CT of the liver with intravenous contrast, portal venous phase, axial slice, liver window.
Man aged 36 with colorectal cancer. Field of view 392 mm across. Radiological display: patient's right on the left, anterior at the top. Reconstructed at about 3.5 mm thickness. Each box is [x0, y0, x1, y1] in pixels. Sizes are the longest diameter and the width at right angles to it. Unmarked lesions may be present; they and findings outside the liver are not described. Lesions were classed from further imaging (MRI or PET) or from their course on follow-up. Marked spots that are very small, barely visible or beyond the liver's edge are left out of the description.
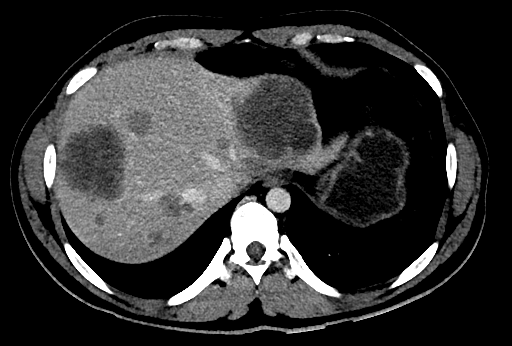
{"findings": "At least six marked liver lesions are seen on this slice. (1) Heterogeneous mass, 76 x 73 mm, in the liver, extending to the liver capsule, within [232, 76, 318, 169]. (2) 58 x 55 mm hypoattenuating mass in the right liver lobe, about 35 HU, within [60, 125, 122, 198]. (3) 19 x 18 mm hypoattenuating focal lesion in the right liver lobe, about 60 HU, within [127, 111, 151, 136]. (4) Hypoattenuating focal lesion, 25 x 15 mm, about 60 HU, in the right liver lobe, within [161, 195, 191, 215]. (5) Round hypoattenuating lesion, 10 x 10 mm, about 45 HU, in the right hepatic lobe, posteriorly, with the slice passing through its inferior margin, within [150, 232, 163, 244]. (6) 7 mm hypoattenuating focal lesion in the right lobe, within [96, 216, 102, 224]. Lesion 6 is too small to characterize on this CT alone.", "appearance": "Lesion 1 measures mostly 20 to 40 HU, relative to about 85 HU in the background liver.", "impression": "Multiple liver lesions, up to 76 mm here.", "outcome": "All of them were malignant."}